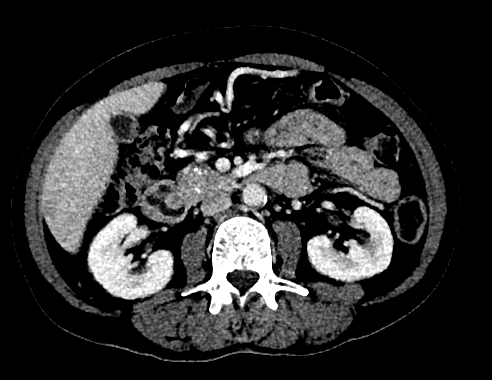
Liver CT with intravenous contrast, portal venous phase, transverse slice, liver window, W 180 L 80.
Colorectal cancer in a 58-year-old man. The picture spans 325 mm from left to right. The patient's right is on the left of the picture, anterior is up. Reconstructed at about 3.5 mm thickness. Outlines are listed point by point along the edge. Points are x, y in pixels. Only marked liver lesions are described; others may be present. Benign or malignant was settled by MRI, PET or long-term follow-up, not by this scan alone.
FINDINGS: A mildly hypoattenuating lesion is seen in the right liver lobe; it measures about 21 by 10 mm on this slice. It measures about 95 HU relative to about 105 HU in the background liver. Its outline runs through 46,188 52,189 57,197 57,210 54,215 54,219 50,219 44,213 44,195.
Impression: Mildly hypoattenuating lesion in the right liver lobe, 21 mm on this slice.
Final class: Malignant lesion.